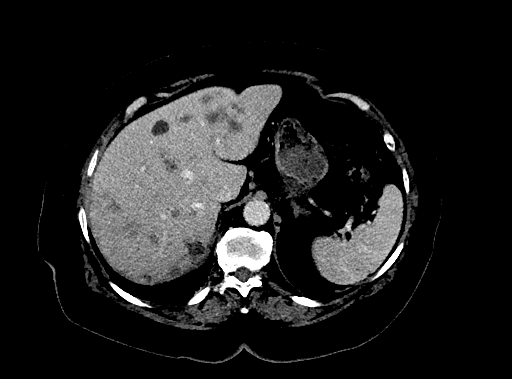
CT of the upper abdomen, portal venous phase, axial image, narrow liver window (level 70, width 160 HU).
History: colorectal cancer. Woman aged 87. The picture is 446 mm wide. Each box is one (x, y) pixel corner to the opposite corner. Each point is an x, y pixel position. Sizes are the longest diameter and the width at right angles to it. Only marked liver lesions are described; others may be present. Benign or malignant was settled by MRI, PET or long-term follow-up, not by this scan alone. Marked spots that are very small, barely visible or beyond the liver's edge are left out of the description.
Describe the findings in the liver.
This slice shows at least 11 marked areas in the liver.
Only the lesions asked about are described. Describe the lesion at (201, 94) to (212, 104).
Hypoattenuating focal lesion in the left lobe, about 11 by 10 mm. It measures about 55 HU relative to about 85 HU in the background liver. It was classed as malignant.
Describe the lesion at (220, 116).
Lobulated or irregular hypoattenuating lesion in the left liver lobe, about 34 by 17 mm. Its attenuation is about 50 HU; the background liver is about 85 HU. It was classed as malignant.
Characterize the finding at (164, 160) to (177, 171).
Hypoattenuating lesion in the liver, about 12 by 9 mm. Its attenuation is about 50 HU; the background liver is about 85 HU. It was classed as malignant.